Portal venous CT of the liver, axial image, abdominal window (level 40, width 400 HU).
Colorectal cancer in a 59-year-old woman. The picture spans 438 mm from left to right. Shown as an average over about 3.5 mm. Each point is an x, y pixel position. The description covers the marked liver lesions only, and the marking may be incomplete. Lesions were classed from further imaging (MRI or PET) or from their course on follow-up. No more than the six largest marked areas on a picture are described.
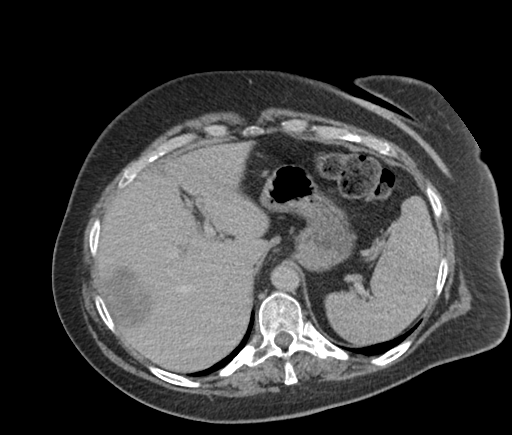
{"findings": "This slice shows two marked liver lesions. (1) Rounded hypoattenuating lesion, 5.2 x 4.6 cm, in the right lobe, at (129, 301). (2) Round hypoattenuating lesion, 1.2 x 1.2 cm, about 50 HU, in the liver, with the slice passing through its superior margin, at (162, 170).", "appearance": "Lesion 1 has about 35 HU lower attenuation than the background liver (50 versus 85 HU).", "impression": "Two liver lesions, the larger 5.2 cm on this slice.", "outcome": "Malignant: lesion 2. Benign: lesion 1. MRI, PET or follow-up imaging settled this, not this scan alone."}